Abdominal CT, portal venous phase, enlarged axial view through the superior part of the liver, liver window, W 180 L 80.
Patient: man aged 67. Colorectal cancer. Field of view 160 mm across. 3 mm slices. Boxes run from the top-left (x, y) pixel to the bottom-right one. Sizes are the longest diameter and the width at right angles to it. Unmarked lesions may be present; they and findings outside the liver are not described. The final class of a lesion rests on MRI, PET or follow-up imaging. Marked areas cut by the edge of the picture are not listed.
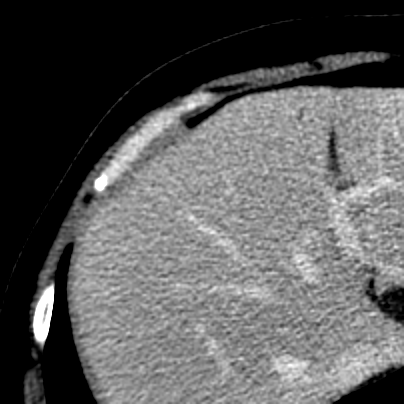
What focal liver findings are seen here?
There is a hypoattenuating focal lesion in the left liver lobe, measuring about 8 by 3 mm.
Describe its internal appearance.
It is too small to characterize.
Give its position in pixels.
Position: (294, 106) to (307, 123).
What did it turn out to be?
It was classed as benign on MRI, PET or follow-up.